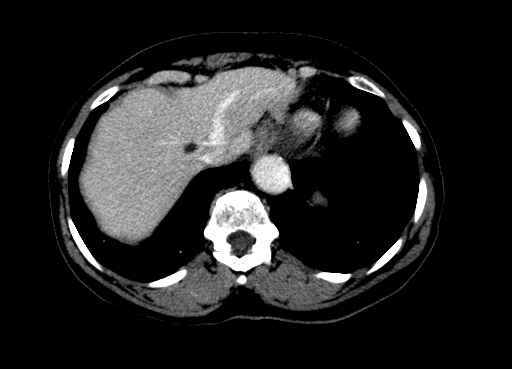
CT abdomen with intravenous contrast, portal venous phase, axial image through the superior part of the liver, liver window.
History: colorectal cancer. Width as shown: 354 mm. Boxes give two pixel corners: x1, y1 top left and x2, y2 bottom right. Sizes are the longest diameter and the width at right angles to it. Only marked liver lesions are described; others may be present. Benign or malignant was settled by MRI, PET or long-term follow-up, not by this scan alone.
Liver: A hypoattenuating focal lesion is seen in the liver; it measures about 0.9 x 0.7 cm on this slice. Location on the image: x1=185 y1=142 x2=197 y2=152.
Summary: Hypoattenuating focal lesion in the liver, up to 0.9 cm here.
Outcome: On further imaging or long-term follow-up, it proved benign.